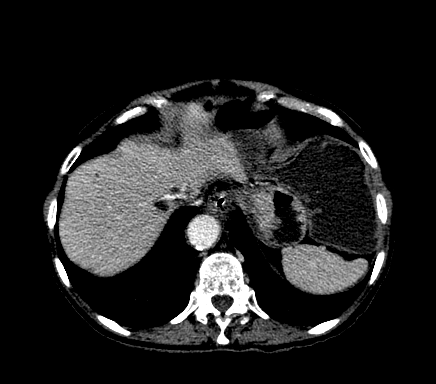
Portal venous abdominal CT, three planes through one lesion, liver window, W 160 L 80.
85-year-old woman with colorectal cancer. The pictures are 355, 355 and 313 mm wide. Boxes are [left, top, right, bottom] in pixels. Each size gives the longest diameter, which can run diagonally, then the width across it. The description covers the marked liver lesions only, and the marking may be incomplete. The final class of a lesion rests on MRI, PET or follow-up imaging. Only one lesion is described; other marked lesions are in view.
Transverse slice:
Ovoid markedly hypoattenuating lesion in the liver, near the dome, about 1.4 x 1.0 cm. It has about 80 HU lower attenuation than the background liver (5 versus 85 HU). It is well defined. Its bounding box is [153, 198, 169, 211].
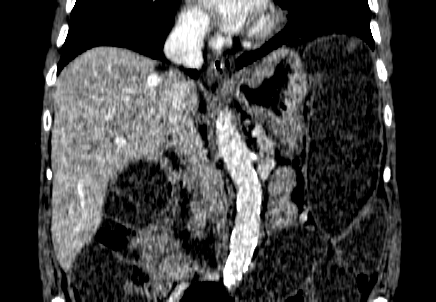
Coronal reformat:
1.3 x 0.9 cm. It lies within [155, 64, 169, 73].
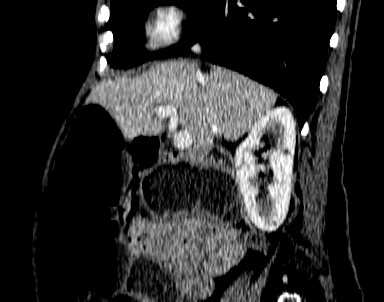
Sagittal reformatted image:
1.1 x 0.9 cm. It lies within [198, 64, 210, 73].
IMPRESSION: Across all its slices, the lesion extends 1.4 cm transverse, 1.1 cm anteroposterior and 0.8 cm craniocaudal, with a volume of about 0.62 mL.
Final classification: Benign.